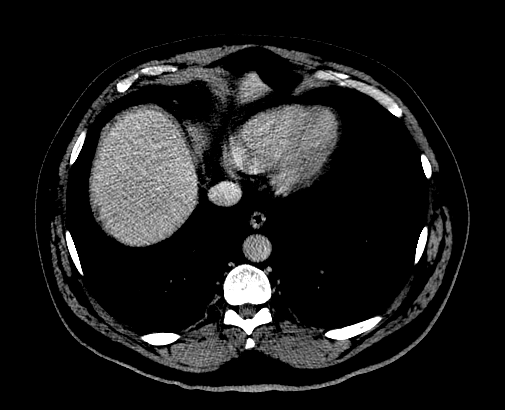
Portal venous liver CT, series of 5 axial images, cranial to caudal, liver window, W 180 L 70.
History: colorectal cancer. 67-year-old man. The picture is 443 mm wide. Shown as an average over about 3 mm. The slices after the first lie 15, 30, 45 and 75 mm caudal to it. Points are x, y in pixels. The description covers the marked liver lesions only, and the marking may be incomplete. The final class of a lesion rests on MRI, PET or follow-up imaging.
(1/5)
No focal liver lesion is marked on this slice.
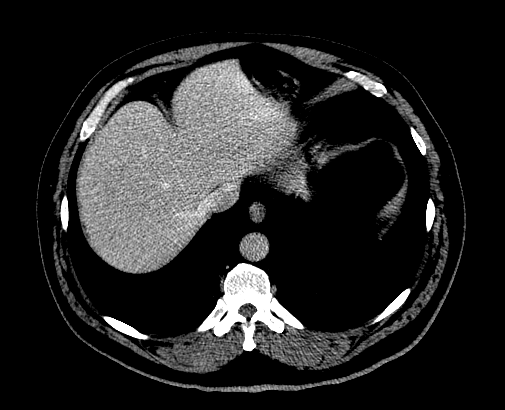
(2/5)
No focal liver lesion is marked on this slice.
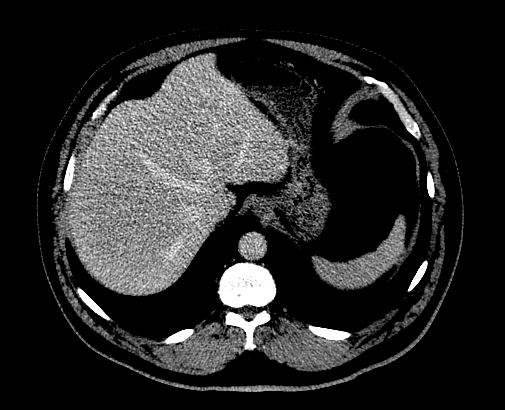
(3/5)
No focal lesion was marked in the liver shown.
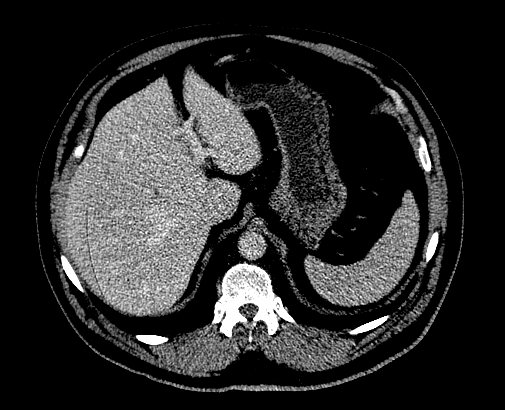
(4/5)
No liver lesion was outlined on this slice.
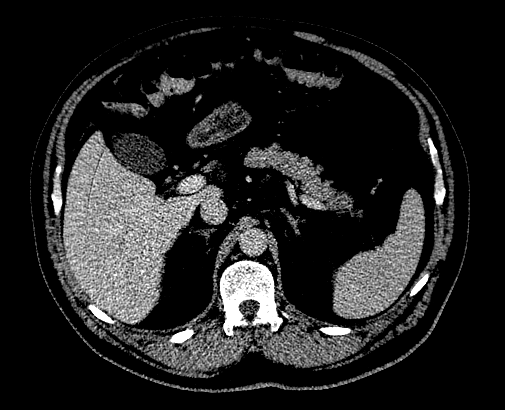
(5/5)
No liver lesion was outlined on this slice.
IMPRESSION: No focal liver lesion is marked in this scan.